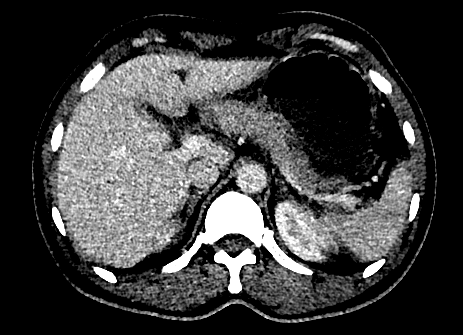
Portal venous liver CT, axial slice, liver window.
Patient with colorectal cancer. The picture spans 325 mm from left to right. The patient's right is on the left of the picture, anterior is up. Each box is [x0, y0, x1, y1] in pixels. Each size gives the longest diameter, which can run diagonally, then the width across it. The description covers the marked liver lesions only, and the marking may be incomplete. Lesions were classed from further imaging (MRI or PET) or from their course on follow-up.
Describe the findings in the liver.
No liver lesion is outlined on this slice.